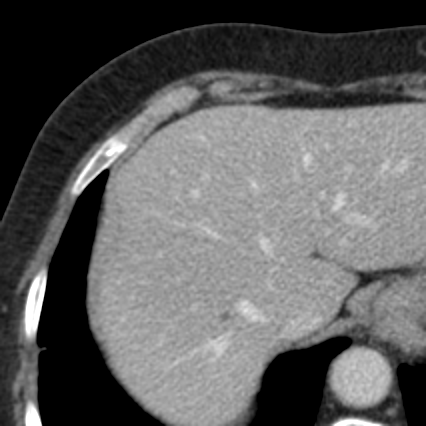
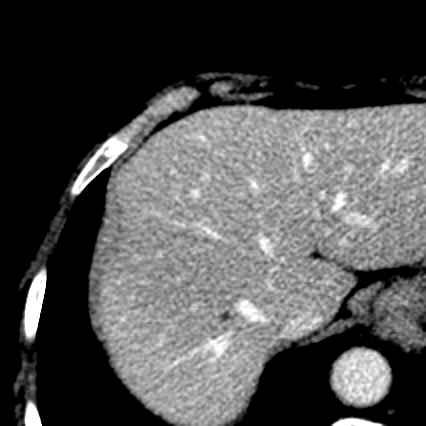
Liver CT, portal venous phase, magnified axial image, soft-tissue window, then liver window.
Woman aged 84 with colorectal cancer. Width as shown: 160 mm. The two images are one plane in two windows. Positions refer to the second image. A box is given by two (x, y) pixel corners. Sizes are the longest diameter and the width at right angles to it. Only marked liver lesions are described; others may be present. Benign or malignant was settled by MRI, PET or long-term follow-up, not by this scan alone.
Description: A hypoattenuating focal lesion is seen in the liver; it measures about 0.6 cm on this slice. It is under 1 cm, too small to characterize on CT. Position: (218, 308)-(231, 321).
Impression: Hypoattenuating focal lesion in the liver, up to 0.6 cm here.
Outcome: On further imaging or long-term follow-up, it proved benign.